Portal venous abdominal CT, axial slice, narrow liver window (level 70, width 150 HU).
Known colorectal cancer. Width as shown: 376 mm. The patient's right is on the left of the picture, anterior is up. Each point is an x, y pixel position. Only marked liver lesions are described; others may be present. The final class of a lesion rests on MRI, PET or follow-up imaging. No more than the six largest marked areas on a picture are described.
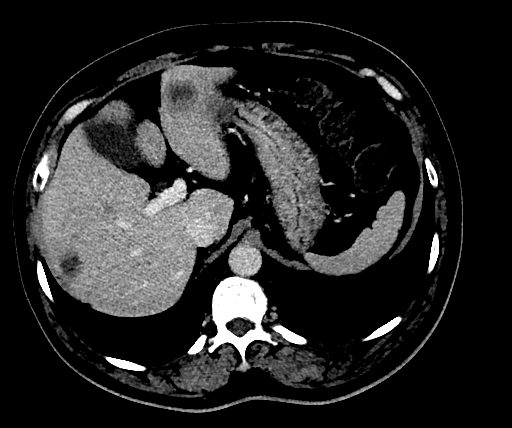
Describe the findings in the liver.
Three focal liver lesions are marked on this slice. (1) 2.3 x 2.2 cm heterogeneous lesion in the liver, at (181, 94). (2) Hypoattenuating lesion, 1.7 x 1.6 cm, about 30 HU, in the right hepatic lobe, posteriorly, at (70, 264). (3) Ovoid mildly hypoattenuating lesion, 1.4 x 1.0 cm, about 50 HU, in the left liver lobe, with the slice passing through its inferior margin, at (213, 103).
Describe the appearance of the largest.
Lesion 1's attenuation varies from about 30 to 55 HU, relative to about 75 HU in the background liver.
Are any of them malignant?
All of them were malignant.